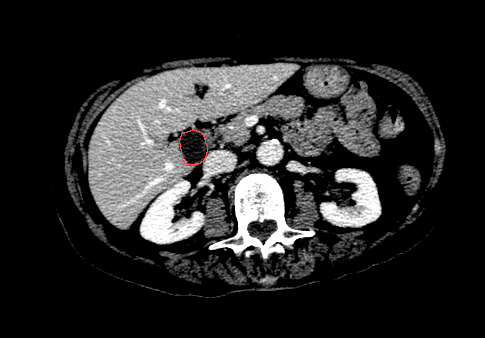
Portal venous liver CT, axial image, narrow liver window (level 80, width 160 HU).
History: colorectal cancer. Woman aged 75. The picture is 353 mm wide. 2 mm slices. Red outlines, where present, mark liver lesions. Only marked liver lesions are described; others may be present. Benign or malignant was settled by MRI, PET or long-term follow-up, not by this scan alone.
Markedly hypoattenuating focal lesion in the liver, about 2.5 x 2.1 cm. Its attenuation is about 10 HU; the background liver is about 100 HU. It was classed as benign on MRI, PET or follow-up.